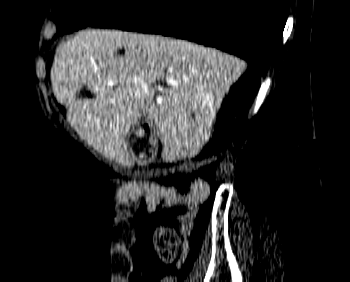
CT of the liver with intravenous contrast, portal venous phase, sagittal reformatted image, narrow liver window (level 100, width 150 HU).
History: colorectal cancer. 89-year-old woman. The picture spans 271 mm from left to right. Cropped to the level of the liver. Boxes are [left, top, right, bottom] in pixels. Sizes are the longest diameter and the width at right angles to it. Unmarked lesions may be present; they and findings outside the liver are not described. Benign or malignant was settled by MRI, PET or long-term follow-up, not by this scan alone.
Liver: A hypoattenuating focal lesion is seen in the right hepatic lobe; it measures about 8 mm on this plane. It is too small to characterize on this CT alone. It lies within [116, 47, 125, 56].
Conclusion: Hypoattenuating focal lesion in the right hepatic lobe, 8 mm on this plane.
Outcome: MRI, PET or follow-up imaging showed it to be benign.